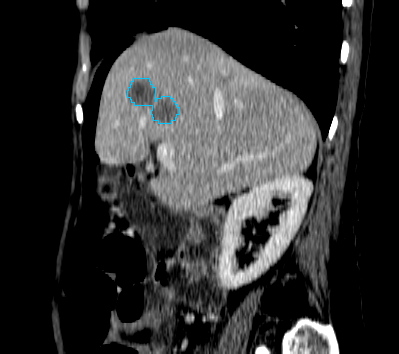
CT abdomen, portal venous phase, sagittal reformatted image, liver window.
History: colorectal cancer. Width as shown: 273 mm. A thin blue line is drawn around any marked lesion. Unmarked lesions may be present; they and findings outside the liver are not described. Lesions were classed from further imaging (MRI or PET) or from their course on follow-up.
Description: An irregularly shaped hypoattenuating mass lesion is seen in the liver; it measures about 3.9 x 2.1 cm on this plane. It has about 40 HU lower attenuation than the background liver (55 versus 95 HU).
Impression: Irregularly shaped hypoattenuating mass lesion in the liver, up to 3.9 cm here.
Final classification: It proved malignant.